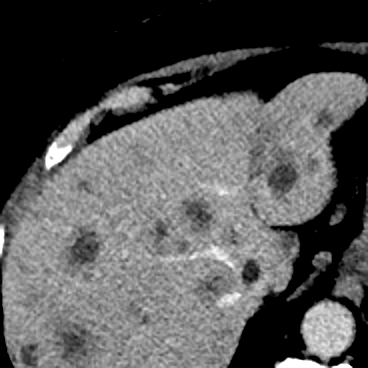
CT of the liver, portal venous phase, enlarged axial view, liver window, W 160 L 70.
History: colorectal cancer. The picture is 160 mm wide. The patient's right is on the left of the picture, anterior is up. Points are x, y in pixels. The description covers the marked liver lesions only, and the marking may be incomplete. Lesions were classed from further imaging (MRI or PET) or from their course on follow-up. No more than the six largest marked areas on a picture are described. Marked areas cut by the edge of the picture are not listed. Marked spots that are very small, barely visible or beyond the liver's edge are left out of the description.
Description: This slice shows at least nine marked liver lesions. (1) Heterogeneous lesion, 28 by 18 mm, in the left hepatic lobe, at (279, 173). (2) 15 by 13 mm rounded hypoattenuating lesion in the right hepatic lobe, with the slice passing through its inferior margin, at (75, 343). (3) Hypoattenuating focal lesion, 16 by 12 mm, in the right hepatic lobe, at (85, 251). (4) Hypoattenuating focal lesion, 16 by 12 mm, in the liver, at (197, 212). (5) Oval hypoattenuating lesion, 12 by 9 mm, in the liver, at (216, 286). (6) Hypoattenuating lesion, 9 mm, in the left hepatic lobe, at (324, 120). Lesion 6 is too small to characterize. Most of lesion 1 measures between 30 and 65 HU, relative to about 80 HU in the background liver.
Summary: Multiple liver lesions in both lobes, up to 28 mm here.
Final class: Those listed were malignant.